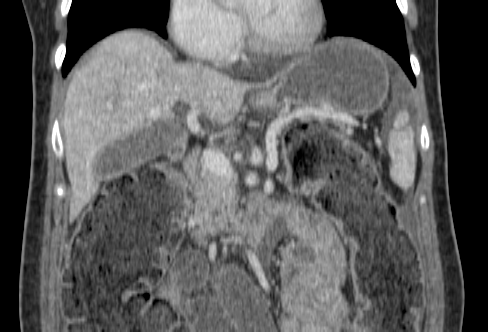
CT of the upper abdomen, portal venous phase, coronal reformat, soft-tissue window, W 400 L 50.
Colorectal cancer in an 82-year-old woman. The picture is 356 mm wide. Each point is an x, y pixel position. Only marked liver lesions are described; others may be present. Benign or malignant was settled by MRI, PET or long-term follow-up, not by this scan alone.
Findings: This plane shows a markedly hypoattenuating lesion of about 15 by 12 mm in the liver. It has about 90 HU lower attenuation than the background liver (15 versus 105 HU). It is well circumscribed. It lies at (180, 109).
IMPRESSION: Markedly hypoattenuating lesion of 15 mm in the liver.
Outcome: Benign lesion.